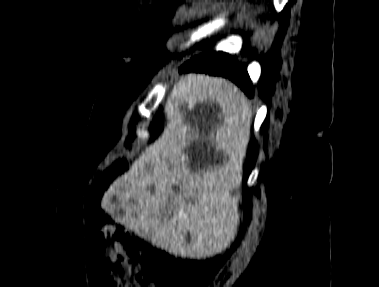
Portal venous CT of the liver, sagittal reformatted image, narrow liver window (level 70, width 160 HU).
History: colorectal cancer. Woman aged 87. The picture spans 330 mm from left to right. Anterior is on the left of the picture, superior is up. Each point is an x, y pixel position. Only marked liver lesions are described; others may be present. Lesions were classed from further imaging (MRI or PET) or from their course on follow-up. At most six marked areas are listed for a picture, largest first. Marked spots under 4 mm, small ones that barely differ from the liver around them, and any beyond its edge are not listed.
Findings: This plane shows at least nine marked areas in the liver. Some of them join outside this plane. (1) Hypoattenuating lesion, 68 by 57 mm, in the right lobe, at (203, 119). (2) Hypoattenuating lesion, 10 by 10 mm, in the right hepatic lobe, at (190, 199). (3) 9 mm hypoattenuating lesion in the right lobe, at (152, 188). (4) 9 mm hypoattenuating focal lesion in the right liver lobe, at (114, 199). (5) Hypoattenuating lesion, 10 by 7 mm, in the right lobe, at (188, 236). (6) 8 mm hypoattenuating lesion in the right hepatic lobe, at (176, 187). Areas 3, 4 and 6 are too small to characterize on this CT alone. Area 1 measures about 30 HU relative to about 80 HU in the background liver.
Summary: Multiple liver lesions in the right lobe, up to 68 mm here. All are hypoattenuating to the liver.
Final classification: All of them were malignant.